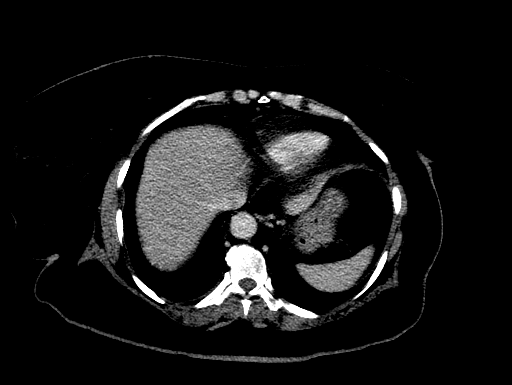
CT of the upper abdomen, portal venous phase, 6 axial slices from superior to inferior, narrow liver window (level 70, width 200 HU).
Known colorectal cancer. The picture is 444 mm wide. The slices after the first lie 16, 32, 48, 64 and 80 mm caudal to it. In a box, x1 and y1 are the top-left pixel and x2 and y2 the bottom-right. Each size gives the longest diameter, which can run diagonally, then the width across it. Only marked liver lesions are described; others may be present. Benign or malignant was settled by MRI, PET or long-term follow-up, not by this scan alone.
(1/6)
No liver lesion was outlined on this slice. The liver measures about 75 HU.
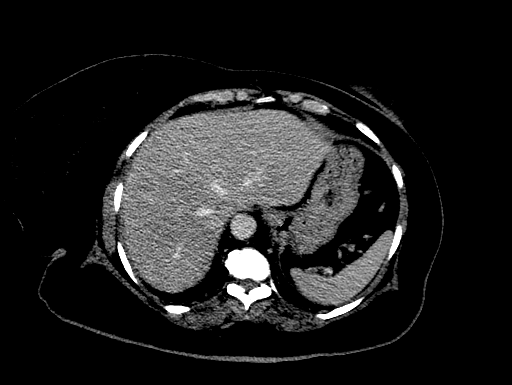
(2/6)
No liver lesion is outlined on this slice. Liver attenuation is about 75 HU.
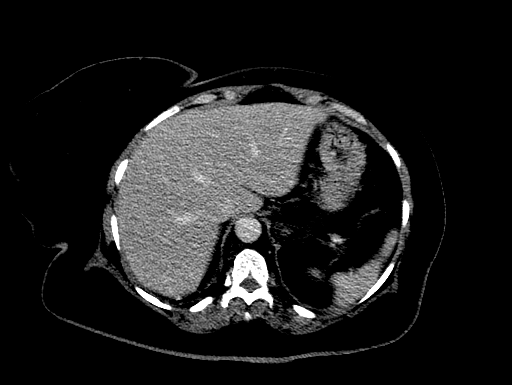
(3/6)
No focal lesion was marked in the liver shown. Liver attenuation is about 80 HU.
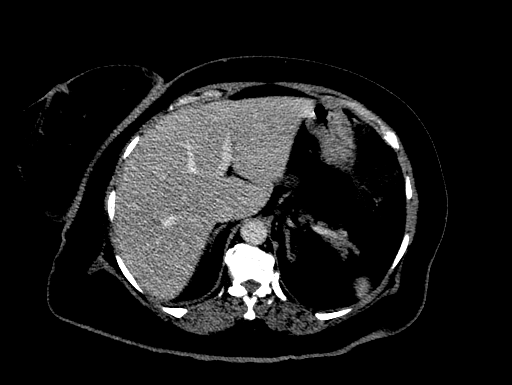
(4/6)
No focal lesion was marked in the liver shown. Liver attenuation is about 75 HU.
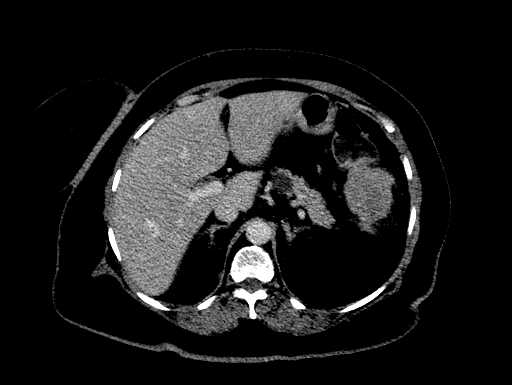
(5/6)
No liver lesion was outlined on this slice. The liver measures about 80 HU.
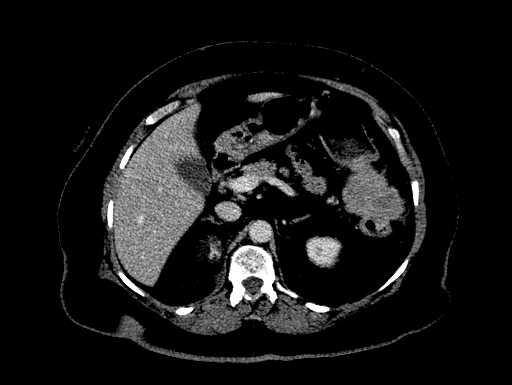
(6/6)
No focal lesion was marked in the liver shown. The liver measures about 80 HU.
IMPRESSION: No focal liver lesion is marked in this scan.